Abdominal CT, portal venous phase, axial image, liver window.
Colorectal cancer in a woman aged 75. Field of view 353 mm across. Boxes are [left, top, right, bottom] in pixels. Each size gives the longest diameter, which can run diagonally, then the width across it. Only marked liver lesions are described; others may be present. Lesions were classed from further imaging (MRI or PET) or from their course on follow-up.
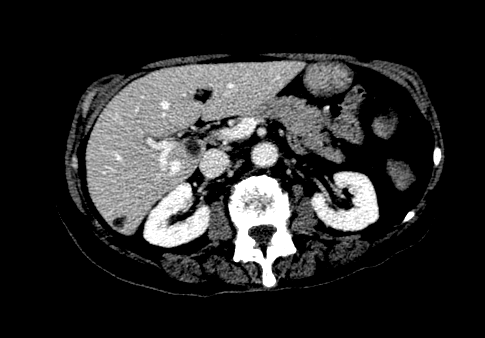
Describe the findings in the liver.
Two marked liver lesions are seen on this slice. (1) Oval hypoattenuating focal lesion, 12 x 10 mm, in the liver, with the slice passing through its superior margin, within [185, 138, 199, 155]. (2) Ovoid hypoattenuating focal lesion, 13 x 9 mm, about 25 HU, in the right lobe, posteriorly, subcapsular, within [112, 215, 127, 228].
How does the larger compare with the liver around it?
Lesion 1's attenuation is about 25 HU; the background liver is about 95 HU.
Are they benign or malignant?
Both were classed as benign on MRI, PET or follow-up.